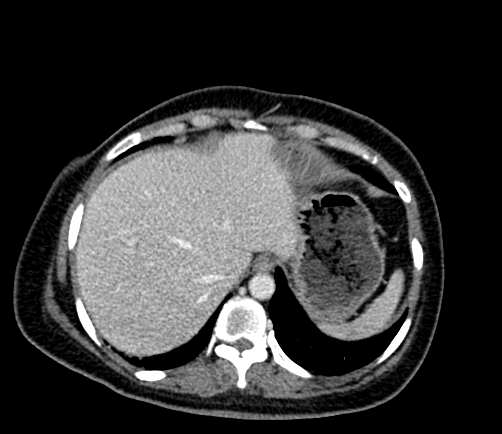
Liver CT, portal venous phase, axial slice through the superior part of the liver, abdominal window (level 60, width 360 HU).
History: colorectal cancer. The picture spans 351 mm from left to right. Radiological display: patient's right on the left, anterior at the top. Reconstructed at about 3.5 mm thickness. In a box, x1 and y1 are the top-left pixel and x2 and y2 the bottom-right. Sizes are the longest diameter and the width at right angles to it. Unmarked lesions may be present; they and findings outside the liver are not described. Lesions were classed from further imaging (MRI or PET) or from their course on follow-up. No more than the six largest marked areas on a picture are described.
No liver lesion is outlined on this slice. Liver attenuation is about 125 HU.